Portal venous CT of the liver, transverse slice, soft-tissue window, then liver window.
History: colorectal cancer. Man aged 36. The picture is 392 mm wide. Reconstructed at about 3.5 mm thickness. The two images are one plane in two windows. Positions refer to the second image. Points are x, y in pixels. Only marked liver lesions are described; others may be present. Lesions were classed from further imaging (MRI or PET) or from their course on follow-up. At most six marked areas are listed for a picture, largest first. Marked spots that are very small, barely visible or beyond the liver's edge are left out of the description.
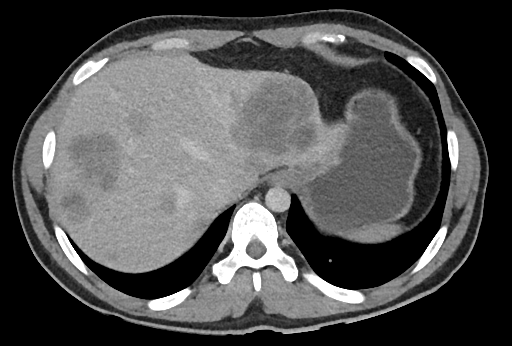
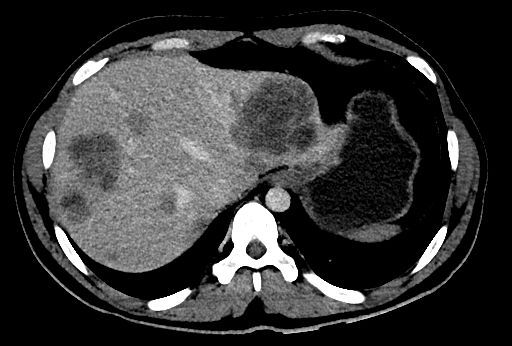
This slice shows at least five marked liver lesions. (1) 6.9 x 6.2 cm hypoattenuating mass lesion in the liver, extending to the liver capsule, at (275, 121). (2) 7.3 x 4.4 cm heterogeneous lesion in the right hepatic lobe, mostly 30 to 60 HU, at (89, 152). (3) Heterogeneous lesion, 2.2 x 1.3 cm, mostly 35 to 70 HU, in the liver, subcapsular, at (200, 227). (4) 1.5 x 1.2 cm ovoid hypoattenuating lesion in the right hepatic lobe, about 65 HU, at (138, 122). (5) 1.2 x 0.9 cm hypoattenuating focal lesion in the right hepatic lobe, about 60 HU, at (169, 206). Lesion 1 measures about 35 HU relative to about 85 HU in the background liver. All of them were classed as malignant.